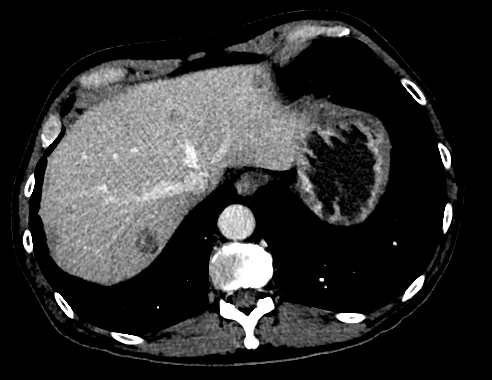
CT of the liver, portal venous phase, transverse slice, narrow liver window (level 80, width 180 HU).
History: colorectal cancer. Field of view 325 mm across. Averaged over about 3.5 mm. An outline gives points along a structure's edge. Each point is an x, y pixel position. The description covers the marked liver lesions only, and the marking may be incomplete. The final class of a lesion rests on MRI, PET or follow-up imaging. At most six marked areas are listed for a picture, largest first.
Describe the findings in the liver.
This slice shows three marked liver lesions. (1) Heterogeneous lesion, 22 by 19 mm, in the right liver lobe, outline 141,224 155,230 159,238 159,249 153,254 139,254 132,249 131,236 133,230. (2) Round mildly hypoattenuating lesion, 15 by 13 mm, about 85 HU, in the liver, with the slice passing through its inferior margin, outline 174,107 183,113 184,119 176,127 171,127 161,121 161,117 164,111 168,108. (3) Hypoattenuating lesion, 16 by 11 mm, about 75 HU, in the left liver lobe, outline 253,69 260,69 267,76 267,86 262,92 259,92 255,88 251,80 250,75.
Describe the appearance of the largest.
Lesion 1's attenuation varies from about 50 to 75 HU, relative to about 90 HU in the adjacent liver.
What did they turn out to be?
All of them proved malignant.